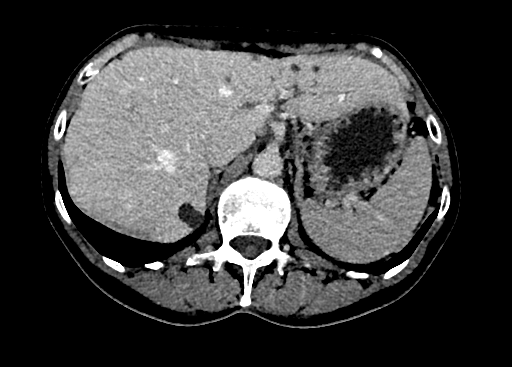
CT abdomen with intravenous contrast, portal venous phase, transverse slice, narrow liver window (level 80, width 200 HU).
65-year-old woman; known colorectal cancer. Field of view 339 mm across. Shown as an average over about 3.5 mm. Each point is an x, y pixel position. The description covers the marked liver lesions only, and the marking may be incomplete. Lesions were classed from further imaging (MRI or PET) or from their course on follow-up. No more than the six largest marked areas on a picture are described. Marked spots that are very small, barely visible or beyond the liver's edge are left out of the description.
Findings: This slice shows at least three marked liver lesions. (1) 18 by 14 mm markedly hypoattenuating lesion in the liver, subcapsular, at (189, 214). (2) Hypoattenuating focal lesion, 6 mm, in the left lobe, at (316, 68). (3) Hypoattenuating focal lesion, 6 mm, in the left hepatic lobe, at (295, 68). Lesions 2 and 3 are too small to characterize. Lesion 1's attenuation is about 10 HU; the background liver is about 105 HU. Its margin is well defined.
Conclusion: Multiple liver lesions, up to 18 mm here. All are hypoattenuating to the liver.
Result of further work-up: All of them proved benign.